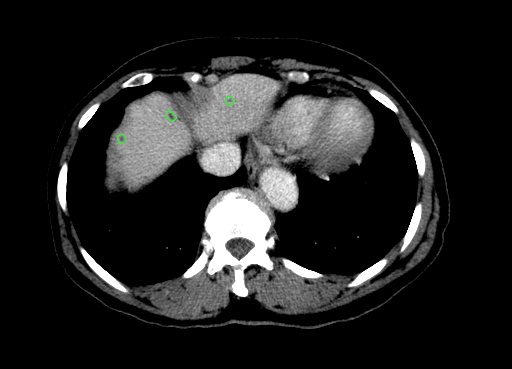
Portal venous CT of the liver, axial image through the superior part of the liver, liver window, W 200 L 80.
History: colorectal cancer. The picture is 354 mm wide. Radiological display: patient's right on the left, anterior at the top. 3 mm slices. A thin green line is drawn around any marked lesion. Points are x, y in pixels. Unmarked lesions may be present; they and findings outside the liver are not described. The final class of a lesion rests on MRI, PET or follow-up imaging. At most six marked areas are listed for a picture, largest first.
Findings: Three marked liver lesions are seen on this slice. (1) Hypoattenuating lesion, 0.5 x 0.2 cm, in the liver, near the dome, at (169, 115). (2) 0.3 cm hypoattenuating lesion in the left hepatic lobe, near the dome, at (229, 101). (3) 0.3 cm hypoattenuating lesion in the right liver lobe, near the hepatic dome, at (121, 138). They are too small to characterize.
Impression: Three liver lesions in both lobes, the largest 0.5 cm on this slice. All are hypoattenuating to the liver.
Outcome: All of them were classed as benign on MRI, PET or follow-up.